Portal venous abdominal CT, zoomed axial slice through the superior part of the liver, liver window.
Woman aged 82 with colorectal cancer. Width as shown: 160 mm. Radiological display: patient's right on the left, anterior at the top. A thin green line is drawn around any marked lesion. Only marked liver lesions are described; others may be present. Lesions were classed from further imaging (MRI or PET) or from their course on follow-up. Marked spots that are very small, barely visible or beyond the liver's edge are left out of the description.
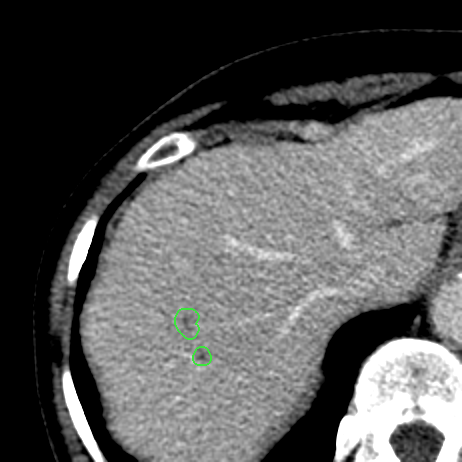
This slice shows a hypoattenuating focal lesion of about 0.8 x 0.4 cm in the right liver lobe. It is under 1 cm, too small to characterize on CT. It was classed as benign on MRI, PET or follow-up.